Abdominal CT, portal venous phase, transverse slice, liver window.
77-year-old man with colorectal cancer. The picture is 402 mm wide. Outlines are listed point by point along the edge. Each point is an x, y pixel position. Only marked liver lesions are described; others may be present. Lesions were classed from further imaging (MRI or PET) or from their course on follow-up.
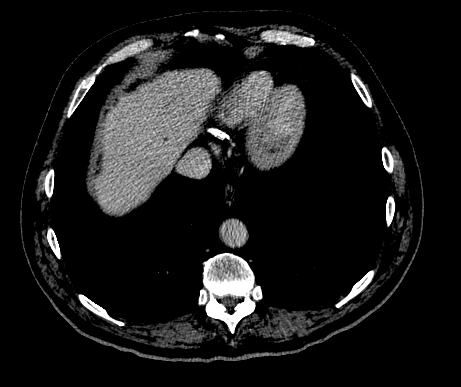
- Findings: Hypoattenuating focal lesion in the liver, near the hepatic dome, about 0.7 x 0.5 cm.
- Appearance: It is under 1 cm, too small to characterize on CT.
- Position: 165,136 168,137 169,140 163,142 163,138.
- Impression: Hypoattenuating focal lesion in the liver, up to 0.7 cm here.
- Outcome: MRI, PET or follow-up imaging showed it to be benign.